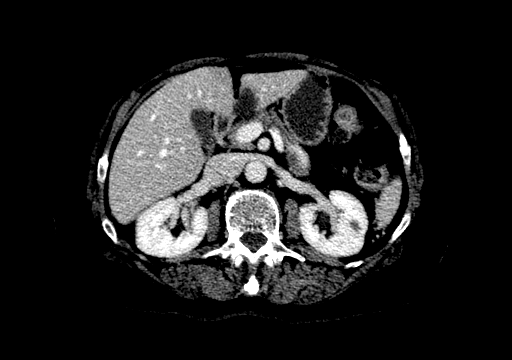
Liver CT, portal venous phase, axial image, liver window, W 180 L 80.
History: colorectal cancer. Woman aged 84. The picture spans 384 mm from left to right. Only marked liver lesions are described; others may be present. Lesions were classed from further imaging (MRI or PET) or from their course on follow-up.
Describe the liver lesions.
An ovoid markedly hypoattenuating lesion is seen in the left hepatic lobe; it measures about 22 x 16 mm on this slice.
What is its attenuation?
It measures about 10 HU relative to about 95 HU in the background liver.
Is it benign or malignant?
Benign.